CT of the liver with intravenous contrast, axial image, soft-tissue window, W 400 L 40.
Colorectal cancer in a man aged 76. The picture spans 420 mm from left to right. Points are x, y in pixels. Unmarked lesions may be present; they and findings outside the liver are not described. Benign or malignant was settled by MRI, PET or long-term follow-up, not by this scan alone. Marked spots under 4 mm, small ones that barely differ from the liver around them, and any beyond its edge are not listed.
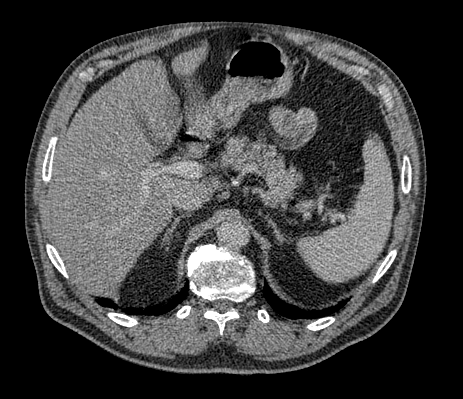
Findings: No liver lesion is outlined on this slice.